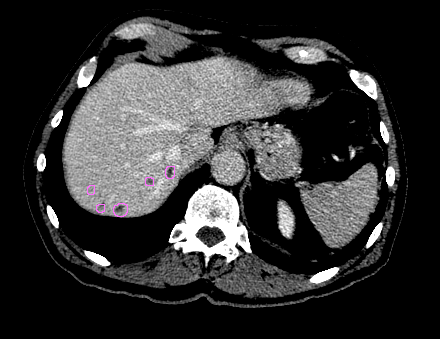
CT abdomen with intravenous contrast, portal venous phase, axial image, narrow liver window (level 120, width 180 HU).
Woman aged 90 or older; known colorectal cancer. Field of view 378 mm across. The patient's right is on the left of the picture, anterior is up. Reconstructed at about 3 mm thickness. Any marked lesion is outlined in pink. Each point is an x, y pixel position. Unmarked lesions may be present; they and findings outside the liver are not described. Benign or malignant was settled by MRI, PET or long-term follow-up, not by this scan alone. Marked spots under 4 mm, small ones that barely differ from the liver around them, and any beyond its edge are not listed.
{"findings": "At least three marked liver lesions are seen on this slice. (1) 1.0 x 0.8 cm hypoattenuating lesion in the right lobe, at (120, 210). (2) Hypoattenuating lesion, 0.8 x 0.5 cm, in the liver, at (170, 171). (3) Hypoattenuating lesion, 0.5 cm, in the right lobe, with the slice passing through its inferior margin, at (149, 181).", "impression": "Multiple liver lesions, up to 1.0 cm here. All are hypoattenuating to the liver.", "outcome": "All of them were benign."}